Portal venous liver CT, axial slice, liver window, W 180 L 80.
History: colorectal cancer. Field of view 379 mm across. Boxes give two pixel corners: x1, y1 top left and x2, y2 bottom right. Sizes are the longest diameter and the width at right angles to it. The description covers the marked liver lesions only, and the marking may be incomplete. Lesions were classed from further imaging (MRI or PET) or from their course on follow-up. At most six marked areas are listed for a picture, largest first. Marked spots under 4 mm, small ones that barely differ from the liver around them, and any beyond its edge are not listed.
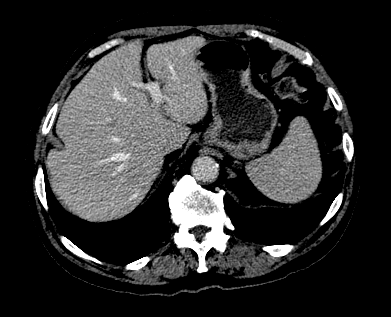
No liver lesion was outlined on this slice. Liver attenuation is about 90 HU.